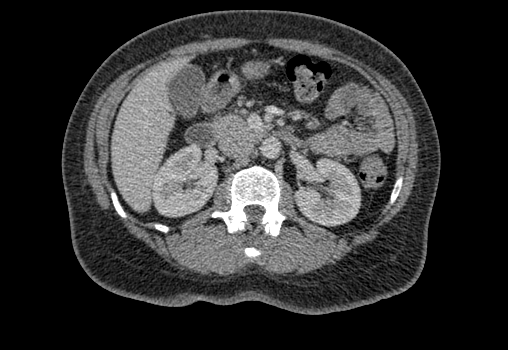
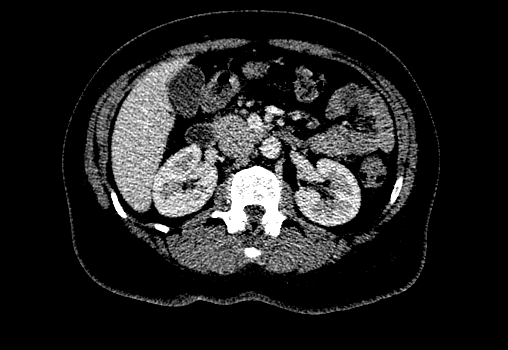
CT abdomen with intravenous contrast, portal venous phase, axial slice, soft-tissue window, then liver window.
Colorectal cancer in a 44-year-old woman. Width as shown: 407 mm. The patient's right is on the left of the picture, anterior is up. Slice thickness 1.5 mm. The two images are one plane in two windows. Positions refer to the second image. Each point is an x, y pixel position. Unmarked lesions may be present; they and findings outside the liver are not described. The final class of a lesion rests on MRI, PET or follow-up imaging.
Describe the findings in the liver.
This slice shows a hypoattenuating lesion of about 6 mm in the right liver lobe.
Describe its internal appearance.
It is too small to characterize on this CT alone.
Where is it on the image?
It lies at (169, 113).
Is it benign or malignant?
It was classed as benign on MRI, PET or follow-up.